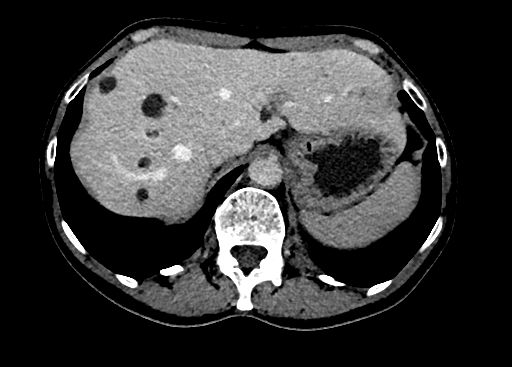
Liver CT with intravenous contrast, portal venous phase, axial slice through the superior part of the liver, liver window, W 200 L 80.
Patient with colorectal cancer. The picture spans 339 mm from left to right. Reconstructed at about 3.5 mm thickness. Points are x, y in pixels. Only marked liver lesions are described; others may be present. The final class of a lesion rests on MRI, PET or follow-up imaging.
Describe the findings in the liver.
This slice shows six marked liver lesions.
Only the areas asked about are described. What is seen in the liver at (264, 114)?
Markedly hypoattenuating lesion in the liver, about 10 x 9 mm. It has about 95 HU lower attenuation than the background liver (10 versus 105 HU). Its margin is well defined. It was classed as benign.
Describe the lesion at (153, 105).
Round markedly hypoattenuating focal lesion in the liver, about 15 x 14 mm. Its attenuation is about 10 HU; the background liver is about 105 HU. Its margin is well defined. It was classed as benign.
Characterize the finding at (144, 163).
Hypoattenuating focal lesion in the right lobe, about 8 x 6 mm. It was classed as benign.